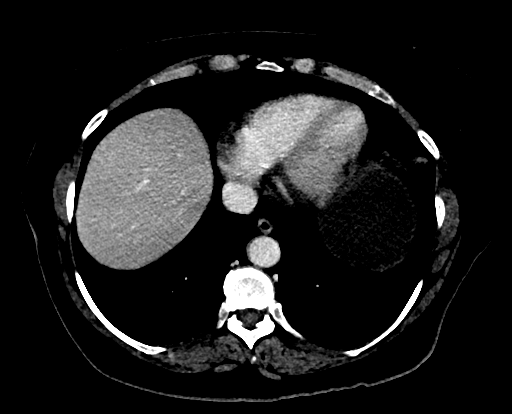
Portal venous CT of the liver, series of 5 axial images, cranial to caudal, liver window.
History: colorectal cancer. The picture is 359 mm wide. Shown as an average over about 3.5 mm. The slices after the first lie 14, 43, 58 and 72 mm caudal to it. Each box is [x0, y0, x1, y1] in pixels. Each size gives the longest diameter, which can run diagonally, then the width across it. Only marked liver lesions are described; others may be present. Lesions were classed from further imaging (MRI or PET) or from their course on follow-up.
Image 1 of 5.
No liver lesion is outlined on this slice. The liver measures about 105 HU.
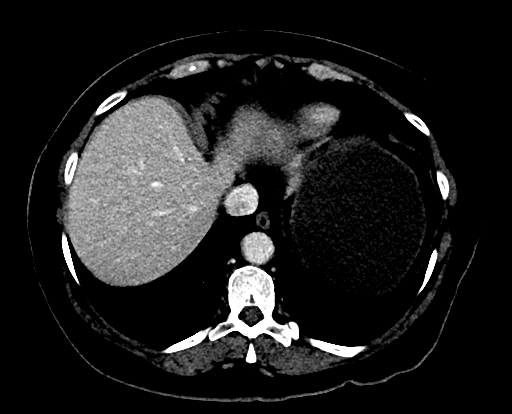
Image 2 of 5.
No focal lesion was marked in the liver shown. Liver attenuation is about 110 HU.
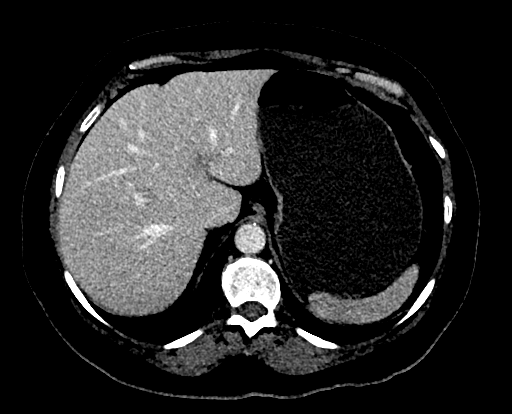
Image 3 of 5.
No focal lesion was marked in the liver shown. The liver measures about 110 HU.
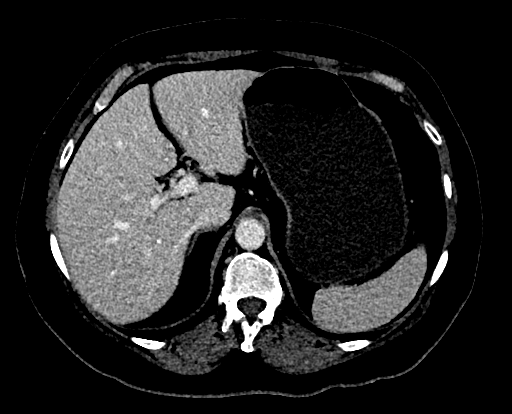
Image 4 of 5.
No focal lesion was marked in the liver shown. Liver attenuation is about 110 HU.
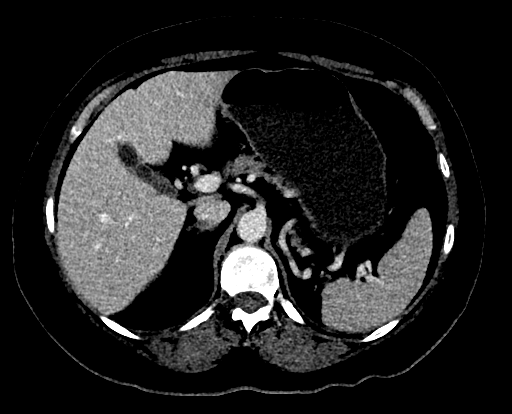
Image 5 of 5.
No focal lesion was marked in the liver shown. The liver measures about 105 HU.
IMPRESSION: No liver lesion was marked on any slice.